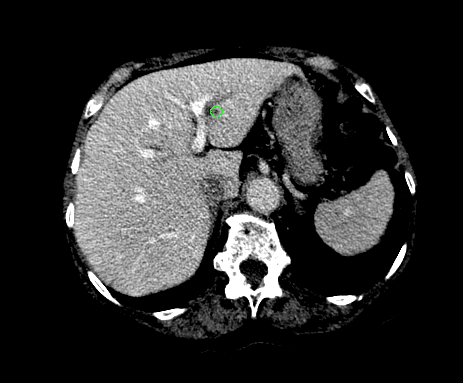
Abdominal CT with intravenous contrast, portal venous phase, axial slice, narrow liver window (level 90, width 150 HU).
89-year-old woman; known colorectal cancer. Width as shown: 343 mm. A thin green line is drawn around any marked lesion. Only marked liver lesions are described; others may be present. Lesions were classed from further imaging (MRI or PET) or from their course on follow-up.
Liver: This slice shows a hypoattenuating lesion of about 5 mm in the liver. It is under 1 cm, too small to characterize on CT.
Summary: Hypoattenuating lesion of 5 mm in the liver.
Outcome: It was classed as benign on MRI, PET or follow-up.